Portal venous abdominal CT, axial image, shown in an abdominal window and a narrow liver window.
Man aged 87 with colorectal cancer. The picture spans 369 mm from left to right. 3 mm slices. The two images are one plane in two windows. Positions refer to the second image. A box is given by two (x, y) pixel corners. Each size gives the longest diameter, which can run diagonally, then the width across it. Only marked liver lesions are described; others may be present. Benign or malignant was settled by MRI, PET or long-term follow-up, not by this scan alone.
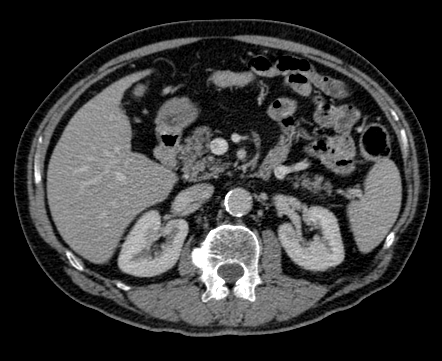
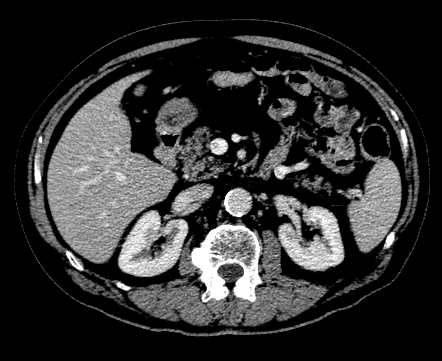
Findings: No focal lesion was marked in the liver shown.